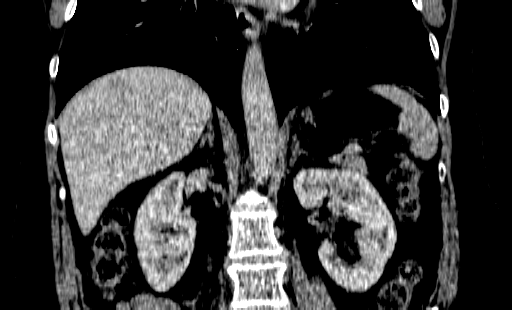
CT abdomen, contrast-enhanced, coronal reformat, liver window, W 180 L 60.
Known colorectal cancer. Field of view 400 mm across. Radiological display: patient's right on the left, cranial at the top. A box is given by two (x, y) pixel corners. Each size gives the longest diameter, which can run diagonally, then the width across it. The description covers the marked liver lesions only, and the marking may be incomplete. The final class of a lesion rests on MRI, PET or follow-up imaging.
Findings: Oval hypoattenuating lesion in the right liver lobe, about 17 by 10 mm. It has about 20 HU lower attenuation than the background liver (65 versus 85 HU). Location on the image: (105, 79)-(125, 89).
Summary: Oval hypoattenuating lesion of 17 mm in the right liver lobe.
Result of further work-up: Malignant.